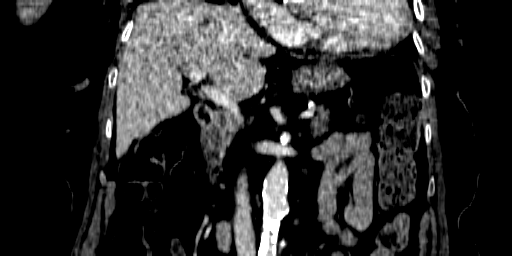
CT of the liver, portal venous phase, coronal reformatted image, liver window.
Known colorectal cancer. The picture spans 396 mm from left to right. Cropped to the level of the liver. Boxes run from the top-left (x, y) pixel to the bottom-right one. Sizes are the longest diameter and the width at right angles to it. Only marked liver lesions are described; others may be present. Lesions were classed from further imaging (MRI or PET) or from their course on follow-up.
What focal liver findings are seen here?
No focal liver lesion is marked on this plane. The liver measures about 110 HU.